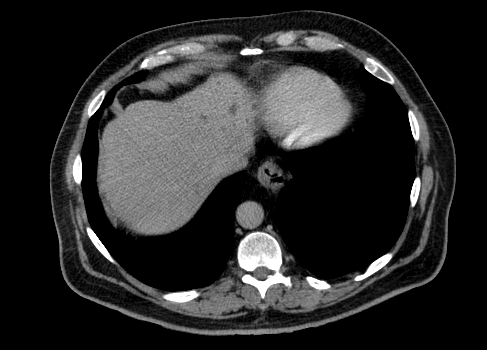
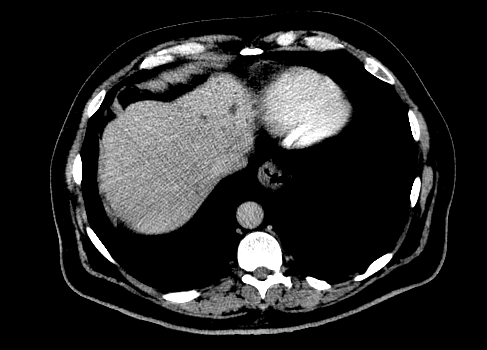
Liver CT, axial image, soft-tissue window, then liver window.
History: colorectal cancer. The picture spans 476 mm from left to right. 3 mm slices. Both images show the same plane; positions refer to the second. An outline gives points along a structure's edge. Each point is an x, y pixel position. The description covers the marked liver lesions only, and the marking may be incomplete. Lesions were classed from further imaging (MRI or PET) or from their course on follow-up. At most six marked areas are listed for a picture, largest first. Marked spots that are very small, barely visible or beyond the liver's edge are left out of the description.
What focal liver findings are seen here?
At least two marked liver lesions are seen on this slice. (1) 12 x 10 mm markedly hypoattenuating focal lesion in the left liver lobe, outline (231, 104) (234, 104) (237, 106) (235, 114) (233, 116) (230, 115) (227, 112) (227, 109). (2) Hypoattenuating lesion, 9 x 6 mm, in the liver, outline (200, 115) (205, 115) (207, 116) (206, 117) (207, 118) (204, 121) (199, 118). Lesion 2 is under 1 cm, too small to characterize on CT.
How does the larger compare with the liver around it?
Lesion 1's attenuation is about 15 HU; the background liver is about 70 HU.
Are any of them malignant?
Both were benign.